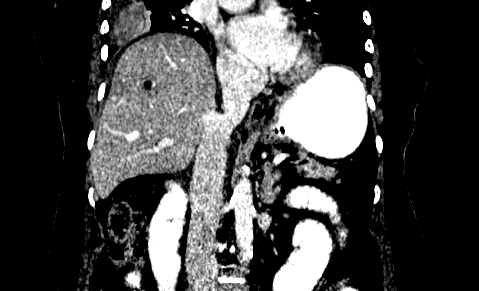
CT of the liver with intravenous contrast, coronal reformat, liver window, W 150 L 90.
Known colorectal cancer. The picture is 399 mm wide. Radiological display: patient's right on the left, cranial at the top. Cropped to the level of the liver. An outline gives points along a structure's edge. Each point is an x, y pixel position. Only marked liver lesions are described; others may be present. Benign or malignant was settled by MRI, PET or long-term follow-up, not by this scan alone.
There is a round hypoattenuating lesion in the right hepatic lobe, measuring about 10 x 9 mm. Its margin is well defined. Outline: 144,81 153,82 153,87 151,90 144,90 142,87. It was classed as benign on MRI, PET or follow-up.